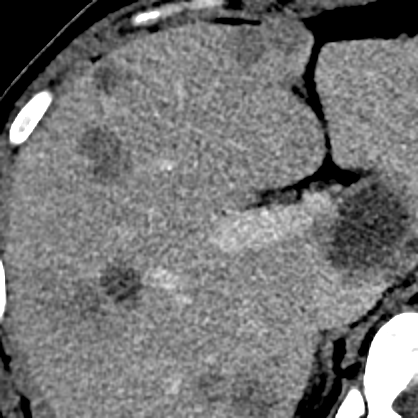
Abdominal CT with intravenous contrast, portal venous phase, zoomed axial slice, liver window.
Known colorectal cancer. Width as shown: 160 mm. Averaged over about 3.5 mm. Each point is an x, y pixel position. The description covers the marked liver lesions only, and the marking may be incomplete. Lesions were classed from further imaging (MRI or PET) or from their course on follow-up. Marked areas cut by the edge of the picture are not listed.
Description: This slice shows at least six marked areas in the liver. Areas 3 and 4 join outside this slice. (1) 2.5 x 1.7 cm ovoid hypoattenuating lesion in the right hepatic lobe, at (109, 159). (2) 2.9 x 1.5 cm hypoattenuating lesion in the liver, at (250, 46). (3) Rounded hypoattenuating lesion, 1.6 x 1.4 cm, in the right liver lobe, at (123, 285). (4) 2.0 x 1.0 cm hypoattenuating lesion in the right lobe, at (89, 307). (5) Round hypoattenuating lesion, 1.2 x 1.2 cm, in the right lobe, anteriorly, with the slice passing through its inferior margin, at (107, 77). (6) 1.1 x 1.0 cm round mildly hypoattenuating lesion in the right liver lobe, posteriorly, at (214, 385). Area 1 has about 30 HU lower attenuation than the background liver (55 versus 85 HU).
Conclusion: Multiple liver lesions, up to 2.9 cm here. All are hypoattenuating to the liver.
Final class: All of them were malignant.